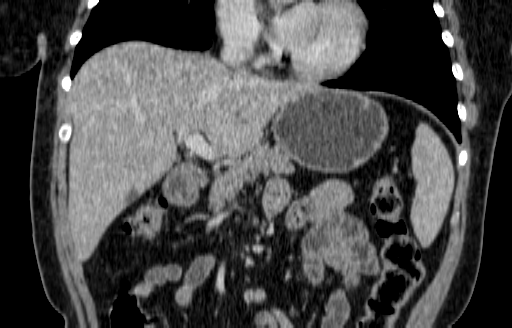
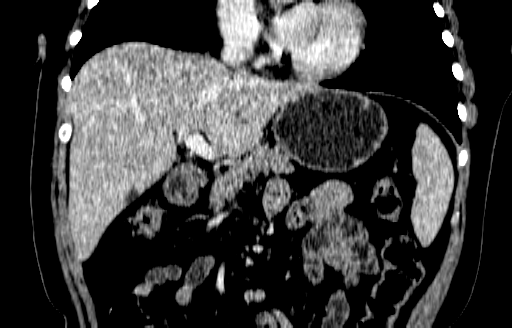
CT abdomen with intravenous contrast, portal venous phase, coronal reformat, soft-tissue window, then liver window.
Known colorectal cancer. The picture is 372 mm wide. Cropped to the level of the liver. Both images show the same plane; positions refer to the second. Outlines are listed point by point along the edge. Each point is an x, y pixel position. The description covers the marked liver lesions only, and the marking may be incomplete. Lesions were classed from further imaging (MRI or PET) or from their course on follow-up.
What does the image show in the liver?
This plane shows a markedly hypoattenuating lesion of about 13 by 7 mm in the right liver lobe, subcapsular.
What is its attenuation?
It has about 85 HU lower attenuation than the background liver (10 versus 95 HU). It is well circumscribed.
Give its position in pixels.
Its edge follows 130,190 137,190 137,192 141,194 139,194 138,197 135,197 134,200 130,200 129,203 127,203 125,198 127,197.
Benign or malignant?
Benign lesion.